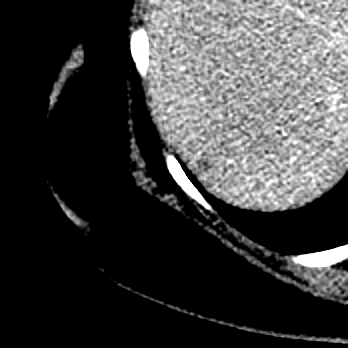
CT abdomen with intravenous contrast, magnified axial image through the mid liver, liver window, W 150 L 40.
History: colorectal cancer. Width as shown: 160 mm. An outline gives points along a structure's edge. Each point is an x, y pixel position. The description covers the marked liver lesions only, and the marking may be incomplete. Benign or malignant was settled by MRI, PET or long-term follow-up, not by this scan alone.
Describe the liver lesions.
There is an ovoid hypoattenuating focal lesion in the right liver lobe, posteriorly, subcapsular, measuring about 11 x 7 mm.
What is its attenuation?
It measures about 35 HU relative to about 60 HU in the background liver.
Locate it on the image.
Its outline runs through 200,156 207,156 209,160 209,169 211,170 209,177 200,177 196,171 196,158.
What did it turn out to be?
Benign.